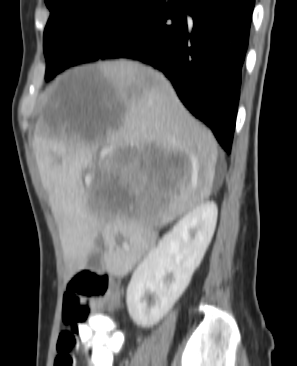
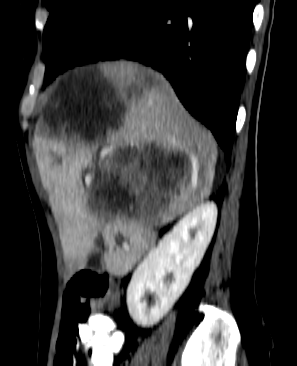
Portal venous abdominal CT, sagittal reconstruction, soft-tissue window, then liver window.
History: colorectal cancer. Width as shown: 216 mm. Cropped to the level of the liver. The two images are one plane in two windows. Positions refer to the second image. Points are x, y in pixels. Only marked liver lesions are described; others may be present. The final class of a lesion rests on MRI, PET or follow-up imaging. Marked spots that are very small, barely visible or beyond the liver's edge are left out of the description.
- Findings: Four marked areas of partly confluent liver lesions are seen on this plane. (1) 81 x 54 mm heterogeneous lesion in the right liver lobe, at (135, 181). (2) Hypoattenuating lesion, 66 x 60 mm, about 30 HU, mainly in the right lobe, extending to the liver capsule, at (83, 105). (3) Lobulated or irregular hypoattenuating focal lesion, 21 x 7 mm, about 75 HU, in the right hepatic lobe, at (153, 221). (4) Hypoattenuating focal lesion, 12 x 9 mm, about 65 HU, in the right lobe, at (134, 89).
- Appearance: Most of area 1 measures between 35 and 65 HU, relative to about 105 HU in the background liver.
- Impression: Multiple liver lesions, up to 81 mm here.
- Outcome: All of them proved malignant.